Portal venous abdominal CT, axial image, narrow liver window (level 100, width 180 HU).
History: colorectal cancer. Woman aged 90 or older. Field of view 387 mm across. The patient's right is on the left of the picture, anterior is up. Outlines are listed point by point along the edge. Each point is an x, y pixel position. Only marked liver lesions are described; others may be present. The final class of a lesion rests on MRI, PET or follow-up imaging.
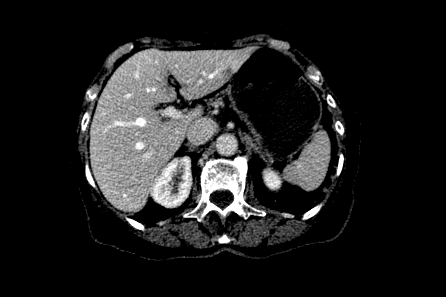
Findings: An oval hypoattenuating focal lesion is seen in the left hepatic lobe; it measures about 12 by 8 mm on this slice. It measures about 85 HU relative to about 120 HU in the background liver. Its outline runs through 228,67 231,68 232,72 226,77 222,77 221,76 222,70.
Summary: Oval hypoattenuating focal lesion of 12 mm in the left hepatic lobe.
Outcome: MRI, PET or follow-up imaging showed it to be benign.